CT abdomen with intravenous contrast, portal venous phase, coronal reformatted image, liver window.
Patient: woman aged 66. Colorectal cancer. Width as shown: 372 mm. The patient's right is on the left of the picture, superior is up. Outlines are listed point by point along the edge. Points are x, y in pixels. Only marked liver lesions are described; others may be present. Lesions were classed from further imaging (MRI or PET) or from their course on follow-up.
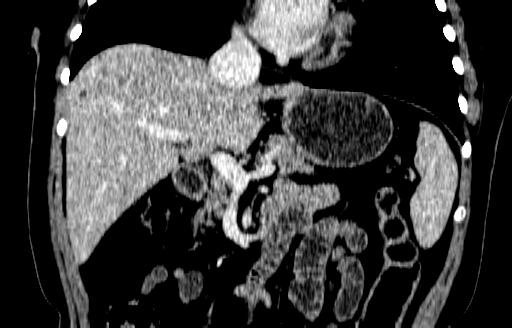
Description: There is a hypoattenuating focal lesion in the right liver lobe, measuring about 7 mm. It is too small to characterize. Outline: 79,91 86,91 85,98 79,98.
Conclusion: Hypoattenuating focal lesion in the right liver lobe, up to 7 mm here.
Outcome: On further imaging or long-term follow-up, it proved benign.